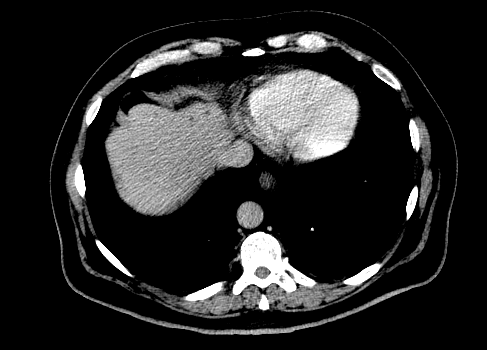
CT abdomen, axial slice through the superior part of the liver, liver window, W 180 L 40.
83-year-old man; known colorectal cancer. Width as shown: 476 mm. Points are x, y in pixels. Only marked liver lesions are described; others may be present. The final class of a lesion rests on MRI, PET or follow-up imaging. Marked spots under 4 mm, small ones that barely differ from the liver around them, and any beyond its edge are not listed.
At least two marked liver lesions are seen on this slice. (1) 6 mm hypoattenuating lesion in the liver, at (191, 118). (2) Hypoattenuating focal lesion, 4 mm, in the liver, at (207, 112). They are too small to characterize. MRI, PET or follow-up imaging showed both to be benign.